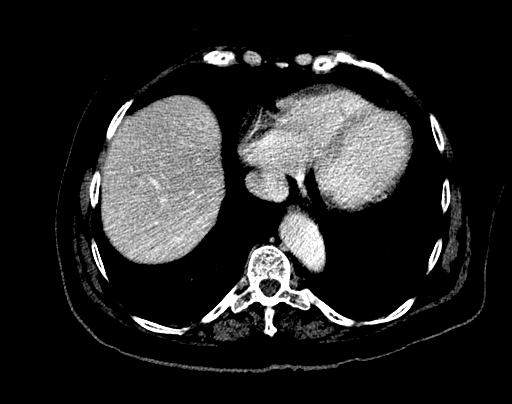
Portal venous abdominal CT, series of 5 axial images, cranial to caudal, liver window.
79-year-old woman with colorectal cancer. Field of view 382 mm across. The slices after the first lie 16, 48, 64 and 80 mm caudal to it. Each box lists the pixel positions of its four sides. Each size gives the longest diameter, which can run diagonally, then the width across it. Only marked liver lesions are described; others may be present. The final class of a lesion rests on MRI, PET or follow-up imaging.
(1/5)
No liver lesion was outlined on this slice. The liver measures about 100 HU.
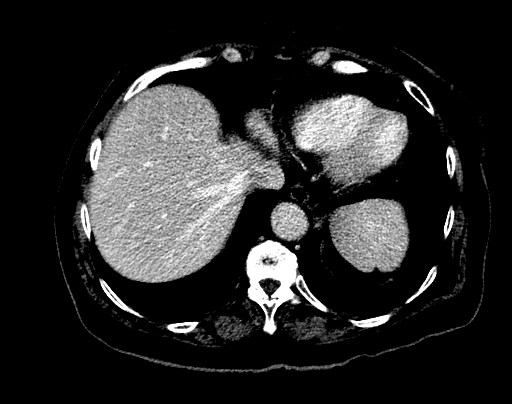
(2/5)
No liver lesion is outlined on this slice. The liver measures about 105 HU.
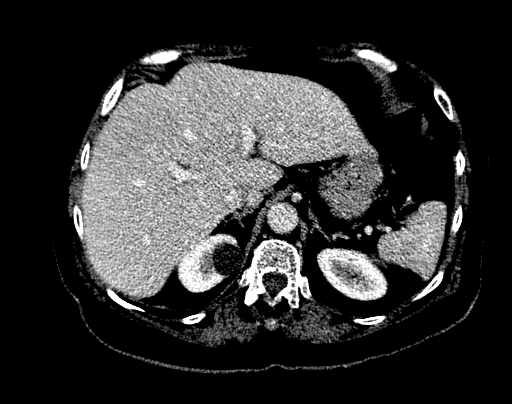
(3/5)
No focal lesion was marked in the liver shown. The liver measures about 105 HU.
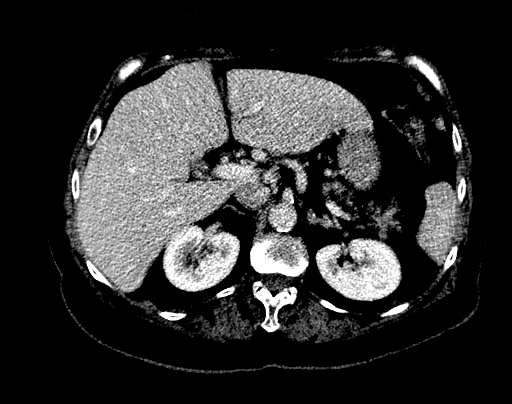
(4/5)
No focal liver lesion is marked on this slice. Liver attenuation is about 105 HU.
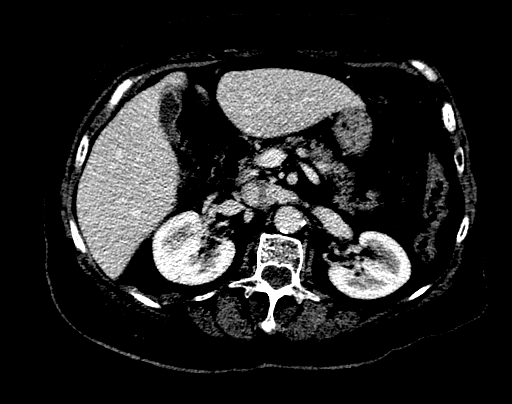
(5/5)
No focal lesion was marked in the liver shown. Liver attenuation is about 110 HU.
Impression: No liver lesion was marked on any slice.